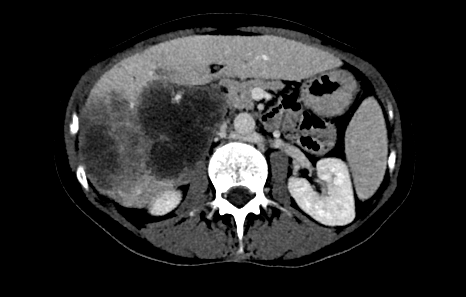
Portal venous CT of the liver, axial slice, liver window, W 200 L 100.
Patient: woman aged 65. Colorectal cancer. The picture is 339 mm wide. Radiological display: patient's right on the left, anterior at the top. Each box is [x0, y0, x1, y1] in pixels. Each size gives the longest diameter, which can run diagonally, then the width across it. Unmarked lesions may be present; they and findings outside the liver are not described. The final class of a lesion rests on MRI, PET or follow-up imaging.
A heterogeneous lesion is seen mainly in the right lobe; it measures about 11.9 x 7.9 cm on this slice. It measures mostly 20 to 60 HU, relative to about 100 HU in the adjacent liver. Its center has lower attenuation than its periphery. It lies within [77, 82, 228, 189]. On further imaging or long-term follow-up, it proved malignant.